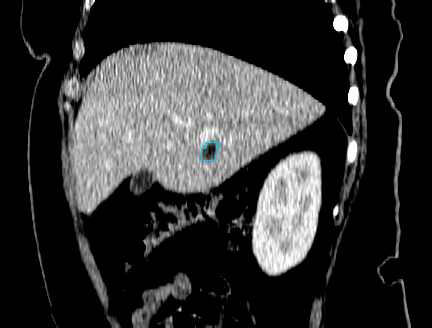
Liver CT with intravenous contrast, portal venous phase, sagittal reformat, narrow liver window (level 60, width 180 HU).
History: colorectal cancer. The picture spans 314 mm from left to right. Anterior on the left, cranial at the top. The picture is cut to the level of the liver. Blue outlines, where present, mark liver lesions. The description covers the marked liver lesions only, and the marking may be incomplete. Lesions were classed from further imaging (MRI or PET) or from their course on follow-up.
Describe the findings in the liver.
Markedly hypoattenuating focal lesion in the right lobe, about 16 x 10 mm.
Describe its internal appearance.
It has about 90 HU lower attenuation than the background liver (0 versus 90 HU). It is well circumscribed.
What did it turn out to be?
MRI, PET or follow-up imaging showed it to be benign.